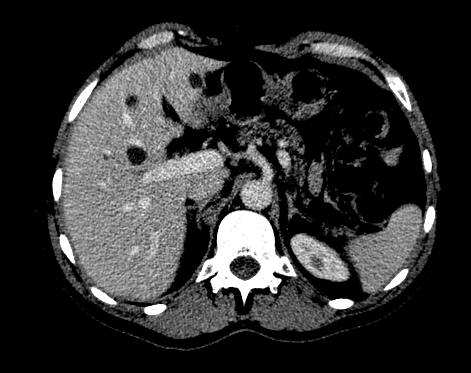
Abdominal CT, portal venous phase, axial, coronal and sagittal views through a lesion, narrow liver window (level 90, width 180 HU).
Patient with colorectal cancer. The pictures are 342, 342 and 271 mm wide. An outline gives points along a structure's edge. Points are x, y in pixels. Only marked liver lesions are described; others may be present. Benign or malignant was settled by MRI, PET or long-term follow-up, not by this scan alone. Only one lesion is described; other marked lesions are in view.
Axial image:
A markedly hypoattenuating lesion is seen in the right liver lobe; it measures about 1.5 x 1.3 cm on this slice. It measures about 5 HU relative to about 95 HU in the background liver. Its margin is well defined. Outline: (132, 146) (139, 147) (145, 152) (146, 157) (141, 164) (133, 164) (131, 162) (129, 155) (127, 154) (127, 150).
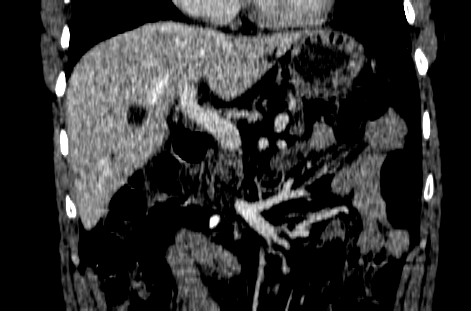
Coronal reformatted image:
1.7 x 1.5 cm. Its outline runs through (130, 105) (144, 105) (146, 110) (146, 117) (141, 126) (133, 126) (131, 121) (127, 120) (127, 110) (129, 109).
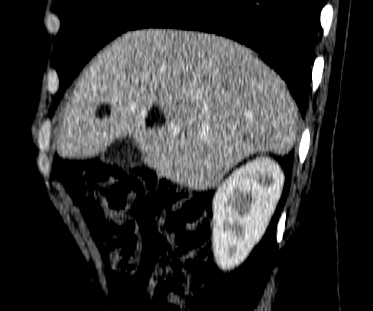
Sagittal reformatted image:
1.8 x 1.4 cm. Its outline runs through (151, 105) (160, 105) (162, 107) (164, 120) (163, 123) (160, 124) (160, 126) (148, 126) (146, 116).
Summary: Across all its slices, the lesion extends 1.5 cm transverse, 1.4 cm anteroposterior and 1.6 cm craniocaudal, with a volume of about 1.8 mL.
Final class: It proved benign.